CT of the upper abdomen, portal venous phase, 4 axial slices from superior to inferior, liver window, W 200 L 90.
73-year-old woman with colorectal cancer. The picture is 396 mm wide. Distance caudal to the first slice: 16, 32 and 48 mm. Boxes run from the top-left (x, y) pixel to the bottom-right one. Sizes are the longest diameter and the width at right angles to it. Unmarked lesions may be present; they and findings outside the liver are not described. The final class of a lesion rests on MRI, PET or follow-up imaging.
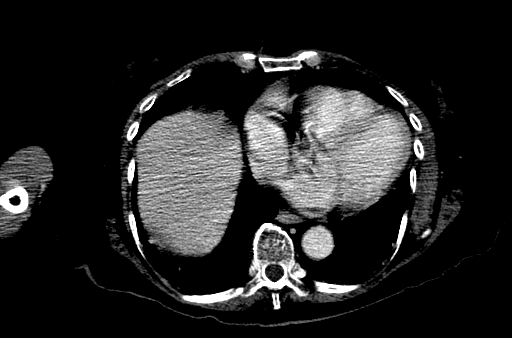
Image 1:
No focal liver lesion is marked on this slice. Liver attenuation is about 105 HU.
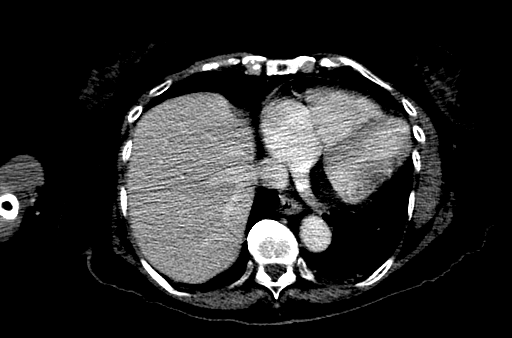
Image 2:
No focal lesion was marked in the liver shown. The liver measures about 105 HU.
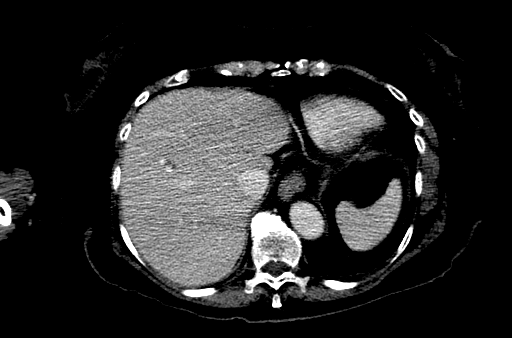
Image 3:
No liver lesion was outlined on this slice. Liver attenuation is about 105 HU.
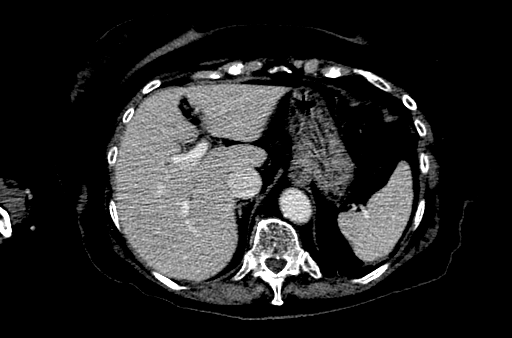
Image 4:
No liver lesion was outlined on this slice. The liver measures about 110 HU.
Impression: No liver lesion was marked on any slice.